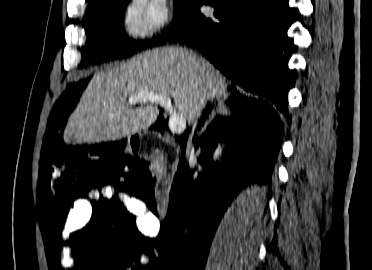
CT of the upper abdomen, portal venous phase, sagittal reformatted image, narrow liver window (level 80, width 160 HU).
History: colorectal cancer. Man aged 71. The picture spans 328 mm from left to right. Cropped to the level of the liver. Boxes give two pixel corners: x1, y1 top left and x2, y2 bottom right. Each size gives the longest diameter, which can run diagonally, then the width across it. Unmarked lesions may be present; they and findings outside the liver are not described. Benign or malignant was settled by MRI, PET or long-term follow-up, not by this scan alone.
- Findings: No focal lesion was marked in the liver shown. The liver measures about 85 HU.